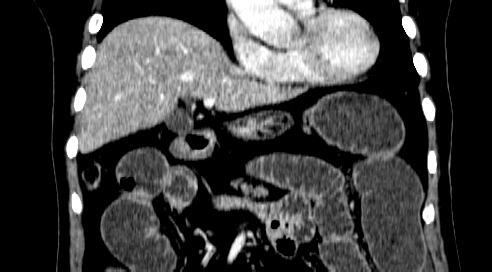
Liver CT, portal venous phase, coronal reformatted image, narrow liver window (level 50, width 200 HU).
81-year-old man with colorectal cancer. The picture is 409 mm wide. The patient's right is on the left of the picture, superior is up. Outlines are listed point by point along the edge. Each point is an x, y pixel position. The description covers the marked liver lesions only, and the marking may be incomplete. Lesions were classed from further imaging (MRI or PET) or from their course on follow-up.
Findings: There is a hypoattenuating focal lesion in the right hepatic lobe, measuring about 1.1 x 0.8 cm. Its attenuation is about 55 HU; the background liver is about 75 HU. Its outline runs through 157,72 163,72 163,74 168,78 166,78 165,81 158,81 159,77 155,76.
Conclusion: Hypoattenuating focal lesion of 1.1 cm in the right hepatic lobe.
Outcome: Malignant.